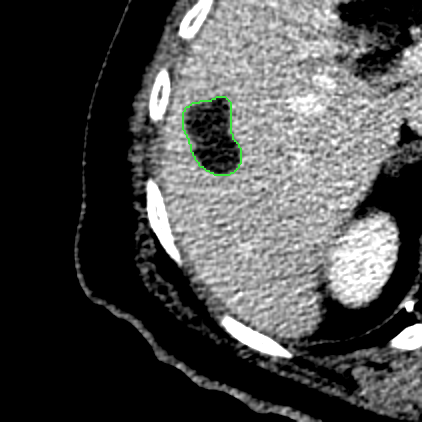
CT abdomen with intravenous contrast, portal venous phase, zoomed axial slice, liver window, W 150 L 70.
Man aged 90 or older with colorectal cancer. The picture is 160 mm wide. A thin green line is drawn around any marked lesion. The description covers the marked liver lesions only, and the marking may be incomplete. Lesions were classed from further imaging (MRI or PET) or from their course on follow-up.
Liver: A markedly hypoattenuating lesion is seen in the right hepatic lobe; it measures about 30 x 24 mm on this slice. Its attenuation is about 10 HU; the background liver is about 95 HU. It is well circumscribed.
Summary: Markedly hypoattenuating lesion in the right hepatic lobe, up to 30 mm here.
Outcome: Benign.